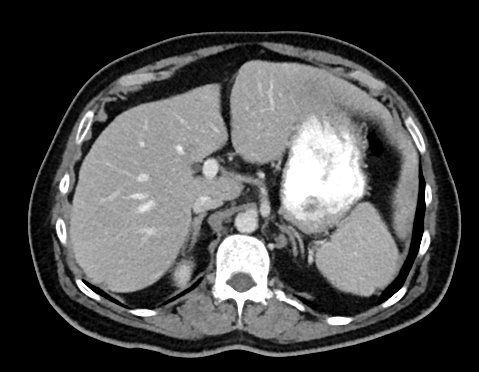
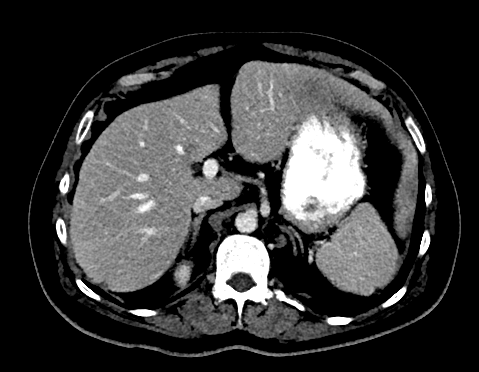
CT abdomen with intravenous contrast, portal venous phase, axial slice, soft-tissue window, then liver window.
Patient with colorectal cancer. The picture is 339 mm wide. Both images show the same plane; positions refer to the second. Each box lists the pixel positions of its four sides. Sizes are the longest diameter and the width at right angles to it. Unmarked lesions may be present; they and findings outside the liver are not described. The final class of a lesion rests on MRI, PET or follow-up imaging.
Liver: No focal lesion was marked in the liver shown. The liver measures about 95 HU.